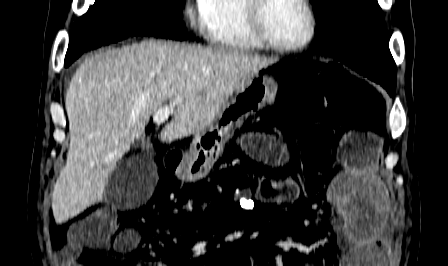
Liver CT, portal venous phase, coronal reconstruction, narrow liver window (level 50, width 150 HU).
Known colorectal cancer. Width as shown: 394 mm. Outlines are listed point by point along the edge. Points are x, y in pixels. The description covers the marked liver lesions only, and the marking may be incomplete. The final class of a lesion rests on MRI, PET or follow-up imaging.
Description: Hypoattenuating focal lesion in the left hepatic lobe, about 9 mm. Its edge follows 200,89 206,89 206,97 199,97 198,91.
Impression: Hypoattenuating focal lesion in the left hepatic lobe, up to 9 mm here.
Outcome: MRI, PET or follow-up imaging showed it to be malignant.